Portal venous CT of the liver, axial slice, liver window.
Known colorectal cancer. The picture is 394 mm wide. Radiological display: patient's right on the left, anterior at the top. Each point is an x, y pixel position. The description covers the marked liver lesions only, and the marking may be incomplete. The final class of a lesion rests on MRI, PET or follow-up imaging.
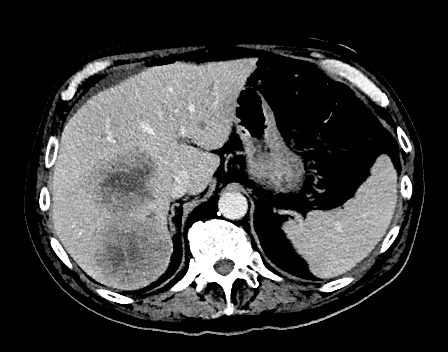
This slice shows two marked liver lesions. (1) Heterogeneous lesion, 123 x 85 mm, mostly in the right hepatic lobe, at (128, 251). (2) 8 mm hypoattenuating focal lesion in the left hepatic lobe, at (201, 124). Lesion 1 measures mostly 30 to 60 HU, relative to about 75 HU in the background liver. Both were classed as malignant.